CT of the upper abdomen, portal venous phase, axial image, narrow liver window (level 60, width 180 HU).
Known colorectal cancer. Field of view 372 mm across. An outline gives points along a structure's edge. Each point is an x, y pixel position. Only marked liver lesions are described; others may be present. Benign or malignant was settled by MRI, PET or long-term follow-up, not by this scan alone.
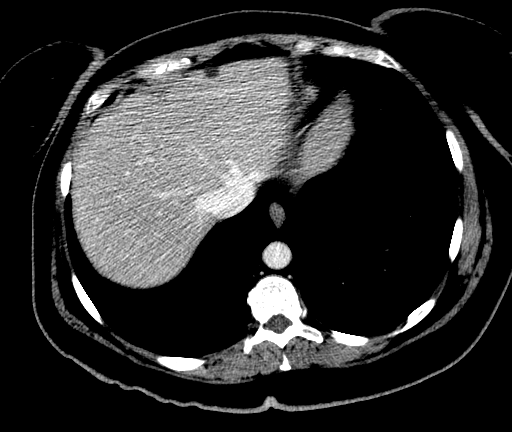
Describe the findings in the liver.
There is a markedly hypoattenuating focal lesion in the left hepatic lobe, subcapsular, measuring about 1.2 x 0.9 cm.
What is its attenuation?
Its attenuation is about 5 HU; the background liver is about 80 HU. It is well defined.
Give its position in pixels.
Its outline runs through (208, 66) (212, 66) (218, 69) (219, 74) (217, 77) (212, 78) (205, 74) (204, 68).
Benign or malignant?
Benign lesion.